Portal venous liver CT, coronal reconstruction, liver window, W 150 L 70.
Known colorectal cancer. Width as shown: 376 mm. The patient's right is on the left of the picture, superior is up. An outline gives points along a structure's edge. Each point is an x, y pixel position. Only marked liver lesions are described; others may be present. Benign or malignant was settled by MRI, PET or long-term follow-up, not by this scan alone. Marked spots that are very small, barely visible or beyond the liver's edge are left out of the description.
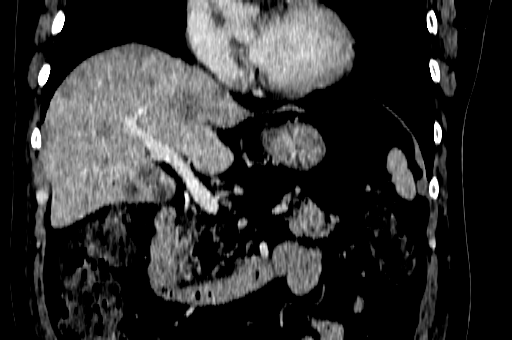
Findings: At least five marked liver lesions are seen on this plane. (1) 38 by 28 mm heterogeneous lesion mainly in the right lobe, outline 142,163 153,163 159,175 156,178 173,189 164,201 154,198 153,189 146,187 143,180 138,182 139,195 136,198 128,198 127,193 124,192 123,182 137,182 138,179 144,179 135,175 139,173. (2) Irregularly shaped hypoattenuating lesion, 33 by 24 mm, in the liver, outline 188,87 190,95 199,95 200,98 204,99 202,100 203,110 194,119 186,119 185,116 181,116 181,112 177,111 176,105 167,105 161,99 180,99 183,97 183,92 177,91 187,90. (3) 13 by 8 mm mildly hypoattenuating lesion in the right hepatic lobe, subcapsular, outline 66,82 69,82 71,84 73,90 73,94 70,95 69,100 68,95 63,93 66,92 65,90 63,90 63,84 65,84. (4) Mildly hypoattenuating lesion, 14 by 8 mm, in the right lobe, with the plane passing through its posterior margin, outline 98,128 109,128 111,140 107,141 106,137 101,137 106,136 107,134 98,132 98,130 96,129. (5) Hypoattenuating lesion, 5 mm, in the right hepatic lobe, with the plane passing through its posterior margin, outline 147,79 152,79 152,83 150,83 150,81. Lesion 1 measures mostly 30 to 55 HU, relative to about 80 HU in the background liver.
Summary: Multiple liver lesions, up to 38 mm here.
Final class: All of them proved malignant.